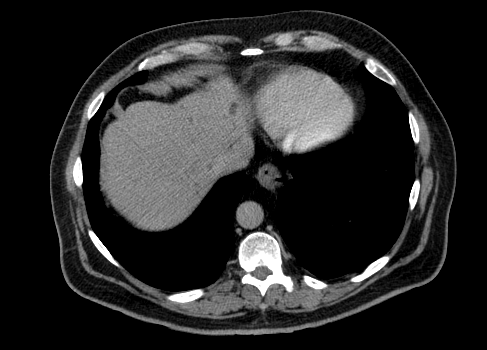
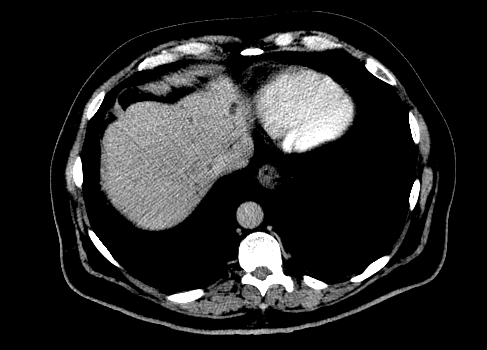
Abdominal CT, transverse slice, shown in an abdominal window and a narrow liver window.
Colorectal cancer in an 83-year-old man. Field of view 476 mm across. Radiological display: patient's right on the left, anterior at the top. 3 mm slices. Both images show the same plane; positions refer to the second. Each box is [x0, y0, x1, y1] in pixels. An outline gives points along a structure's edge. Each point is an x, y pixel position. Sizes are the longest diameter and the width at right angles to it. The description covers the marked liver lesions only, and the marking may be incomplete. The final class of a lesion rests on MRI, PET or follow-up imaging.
- Findings: Five marked liver lesions are seen on this slice. (1) 1.5 x 0.8 cm markedly hypoattenuating focal lesion in the left liver lobe, outline 234,101 237,104 237,108 234,110 235,113 229,114 228,109 232,102. (2) Hypoattenuating focal lesion, 0.7 cm, in the liver, outline 209,164 212,165 212,168 210,170 208,170 206,167. (3) Hypoattenuating focal lesion, 0.7 x 0.5 cm, in the liver, within [188, 116, 193, 122]. (4) Hypoattenuating lesion, 0.5 cm, in the right hepatic lobe, within [195, 183, 199, 186]. (5) Hypoattenuating focal lesion, 0.4 cm, in the right lobe, within [196, 191, 199, 194]. Lesions 2, 3, 4 and 5 are under 1 cm, too small to characterize on CT.
- Appearance: Lesion 1's attenuation is about 10 HU; the background liver is about 60 HU.
- Impression: Five liver lesions in both lobes, the largest 1.5 cm on this slice. All are hypoattenuating to the liver.
- Outcome: All of them proved benign.